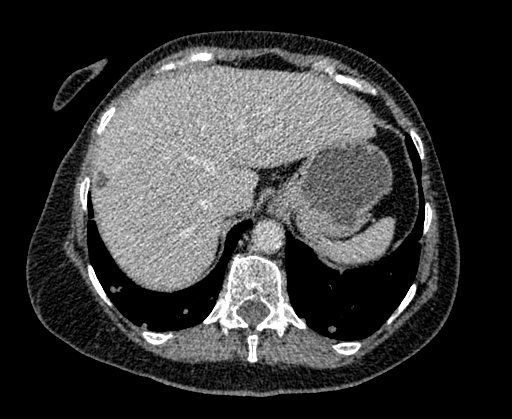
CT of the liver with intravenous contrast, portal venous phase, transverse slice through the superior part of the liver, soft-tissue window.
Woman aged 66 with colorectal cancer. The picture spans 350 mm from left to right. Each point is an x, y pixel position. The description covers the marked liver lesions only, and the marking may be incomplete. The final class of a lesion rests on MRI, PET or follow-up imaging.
- Findings: Hypoattenuating lesion in the right lobe, about 14 by 11 mm.
- Appearance: It has about 80 HU lower attenuation than the background liver (25 versus 105 HU). It is well defined.
- Position: It lies at (101, 180).
- Impression: Hypoattenuating lesion in the right lobe, 14 mm on this slice.
- Outcome: It proved benign.